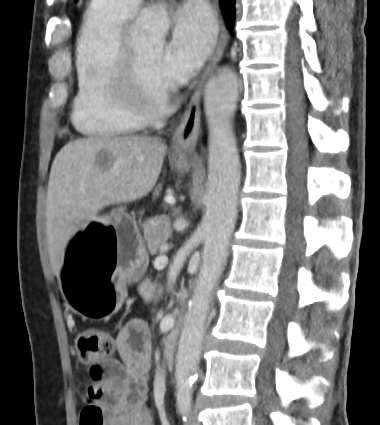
CT abdomen with intravenous contrast, portal venous phase, sagittal reformatted image, abdominal window (level 50, width 400 HU).
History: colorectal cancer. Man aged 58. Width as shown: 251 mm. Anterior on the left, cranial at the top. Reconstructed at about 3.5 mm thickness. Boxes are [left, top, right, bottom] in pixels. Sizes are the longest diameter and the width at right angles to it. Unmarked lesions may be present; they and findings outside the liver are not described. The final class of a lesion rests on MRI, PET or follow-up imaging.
- Findings: There is a hypoattenuating lesion in the left liver lobe, measuring about 18 x 15 mm.
- Appearance: It measures about 50 HU relative to about 100 HU in the background liver.
- Position: It lies within [94, 147, 116, 172].
- Impression: Hypoattenuating lesion in the left liver lobe, up to 18 mm here.
- Outcome: On further imaging or long-term follow-up, it proved malignant.